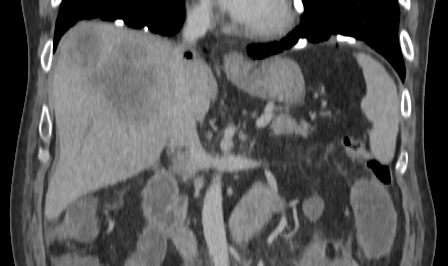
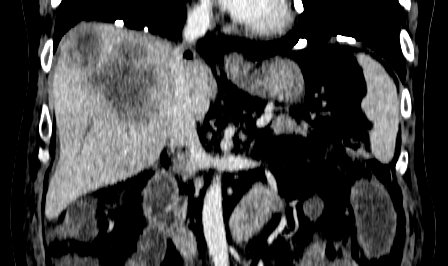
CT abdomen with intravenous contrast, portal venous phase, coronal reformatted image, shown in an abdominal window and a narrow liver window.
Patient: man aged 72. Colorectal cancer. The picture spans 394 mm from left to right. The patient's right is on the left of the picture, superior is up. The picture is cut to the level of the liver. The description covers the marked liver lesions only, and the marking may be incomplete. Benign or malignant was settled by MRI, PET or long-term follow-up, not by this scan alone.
- Findings: This plane shows a heterogeneous mass lesion of about 104 by 74 mm in the right liver lobe.
- Appearance: Most of it measures between 25 and 50 HU, relative to about 70 HU in the background liver.
- Impression: Heterogeneous mass lesion of 104 mm in the right liver lobe.
- Outcome: Malignant.